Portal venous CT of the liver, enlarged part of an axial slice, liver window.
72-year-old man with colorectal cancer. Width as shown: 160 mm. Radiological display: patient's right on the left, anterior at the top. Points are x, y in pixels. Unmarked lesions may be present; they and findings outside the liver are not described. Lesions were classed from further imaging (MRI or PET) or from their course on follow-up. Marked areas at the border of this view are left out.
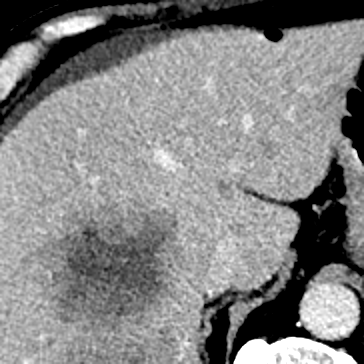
Liver: This slice shows at least two marked liver lesions. (1) 6.9 x 5.5 cm heterogeneous mass in the right hepatic lobe, at (110, 268). (2) 1.2 x 0.8 cm mildly hypoattenuating focal lesion in the left liver lobe, about 60 HU, at (270, 149). Most of lesion 1 measures between 25 and 60 HU, relative to about 75 HU in the background liver.
IMPRESSION: Multiple liver lesions in both lobes, up to 6.9 cm here.
Result of further work-up: Both were malignant.